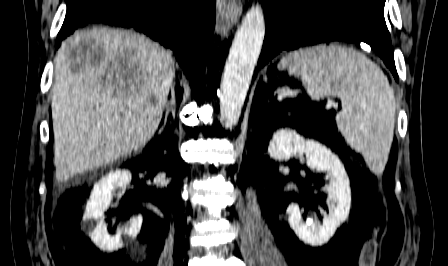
Portal venous abdominal CT, coronal reconstruction, liver window, W 150 L 50.
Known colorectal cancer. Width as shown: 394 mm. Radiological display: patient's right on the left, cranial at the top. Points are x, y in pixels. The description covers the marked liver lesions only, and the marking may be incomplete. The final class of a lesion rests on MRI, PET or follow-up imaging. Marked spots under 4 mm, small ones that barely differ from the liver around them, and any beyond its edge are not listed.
One marked liver lesion is cut in three separate parts on this plane. (1) 5.3 x 4.0 cm mildly hypoattenuating mass in the right hepatic lobe, at (122, 76). (2) 4.4 x 3.2 cm hypoattenuating lesion in the right hepatic lobe, at (88, 53). (3) 1.4 x 1.2 cm hypoattenuating focal lesion in the right hepatic lobe, at (150, 101). Part 1 has about 20 HU lower attenuation than the background liver (50 versus 70 HU). The lesion was classed as malignant on MRI, PET or follow-up.